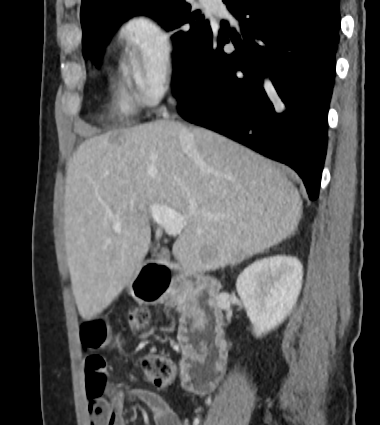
Portal venous CT of the liver, sagittal reformatted image, soft-tissue window.
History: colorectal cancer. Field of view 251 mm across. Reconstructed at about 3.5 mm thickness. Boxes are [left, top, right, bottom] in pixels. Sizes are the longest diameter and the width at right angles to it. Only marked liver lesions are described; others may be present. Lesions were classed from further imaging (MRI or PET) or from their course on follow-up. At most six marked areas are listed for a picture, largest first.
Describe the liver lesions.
Three marked liver lesions are seen on this plane. (1) Hypoattenuating lesion, 1.9 x 1.4 cm, in the right liver lobe, within [195, 242, 219, 264]. (2) 1.4 x 1.1 cm oval hypoattenuating lesion in the liver, about 75 HU, within [106, 131, 127, 146]. (3) 1.3 x 0.9 cm hypoattenuating lesion in the right hepatic lobe, subcapsular, about 85 HU, within [227, 247, 246, 261].
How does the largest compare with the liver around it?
Lesion 1 has about 25 HU lower attenuation than the background liver (80 versus 105 HU).
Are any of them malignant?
All of them were malignant.